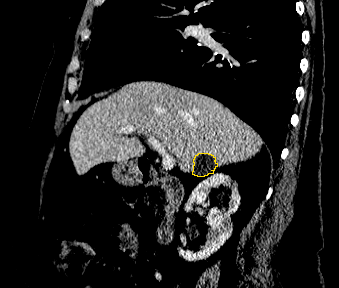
Portal venous CT of the liver, sagittal reconstruction, narrow liver window (level 70, width 180 HU).
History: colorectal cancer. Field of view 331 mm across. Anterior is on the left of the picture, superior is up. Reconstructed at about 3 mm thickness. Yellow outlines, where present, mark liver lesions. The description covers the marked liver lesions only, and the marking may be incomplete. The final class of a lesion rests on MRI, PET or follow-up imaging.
Description: A round markedly hypoattenuating focal lesion is seen in the right liver lobe, subcapsular; it measures about 25 x 23 mm on this plane. It has about 85 HU lower attenuation than the background liver (0 versus 85 HU). Its margin is well defined.
Conclusion: Round markedly hypoattenuating focal lesion of 25 mm in the right liver lobe.
Outcome: MRI, PET or follow-up imaging showed it to be benign.